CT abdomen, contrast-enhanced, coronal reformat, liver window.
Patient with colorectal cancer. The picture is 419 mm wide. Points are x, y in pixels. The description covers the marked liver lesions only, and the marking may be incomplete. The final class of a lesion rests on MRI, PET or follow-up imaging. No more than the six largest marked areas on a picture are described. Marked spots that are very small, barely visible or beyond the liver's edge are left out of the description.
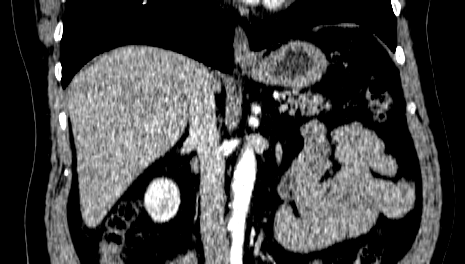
Description: No focal liver lesion is marked on this plane. The liver measures about 65 HU.